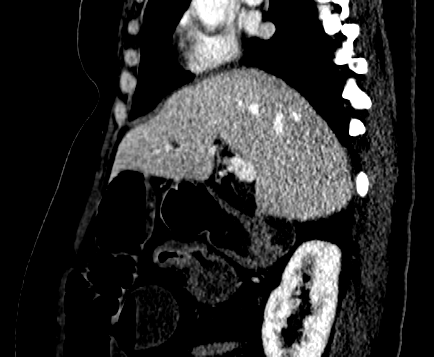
Portal venous CT of the liver, sagittal reconstruction, narrow liver window (level 110, width 180 HU).
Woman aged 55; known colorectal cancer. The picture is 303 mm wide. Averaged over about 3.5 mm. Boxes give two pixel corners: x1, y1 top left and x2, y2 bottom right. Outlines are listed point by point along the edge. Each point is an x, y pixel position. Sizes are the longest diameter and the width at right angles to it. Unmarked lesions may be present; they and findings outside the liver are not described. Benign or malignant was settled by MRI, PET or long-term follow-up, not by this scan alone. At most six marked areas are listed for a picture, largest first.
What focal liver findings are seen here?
No liver lesion is outlined on this plane. Liver attenuation is about 120 HU.